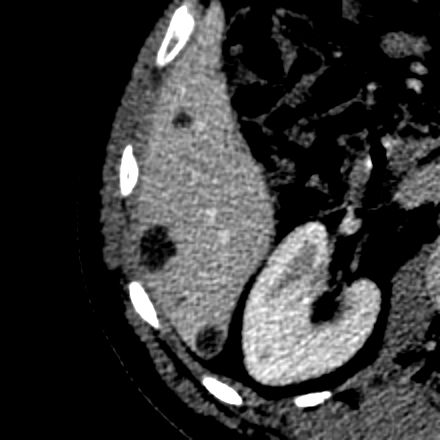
Liver CT, portal venous phase, enlarged axial view, liver window, W 180 L 90.
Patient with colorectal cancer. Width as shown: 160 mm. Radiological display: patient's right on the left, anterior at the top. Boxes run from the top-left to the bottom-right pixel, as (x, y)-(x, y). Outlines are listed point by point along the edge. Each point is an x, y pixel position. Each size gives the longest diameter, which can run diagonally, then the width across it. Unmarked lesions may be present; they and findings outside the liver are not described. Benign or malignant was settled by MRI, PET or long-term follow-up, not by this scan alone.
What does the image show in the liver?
Four marked liver lesions are seen on this slice. (1) Markedly hypoattenuating lesion, 1.7 x 1.4 cm, in the right lobe, inferiorly, outline (156, 226) (165, 228) (171, 234) (175, 253) (161, 271) (146, 271) (140, 265) (138, 257) (138, 238) (142, 232). (2) Round markedly hypoattenuating focal lesion, 1.1 x 0.9 cm, in the right hepatic lobe, in its inferior part, posteriorly, subcapsular, outline (208, 324) (215, 324) (221, 330) (221, 343) (215, 351) (202, 351) (196, 343) (198, 332). (3) 0.8 x 0.6 cm hypoattenuating lesion in the right lobe, inferiorly, within (174, 112)-(195, 127). (4) Hypoattenuating lesion, 0.5 cm, in the right lobe, inferiorly, posteriorly, outline (178, 296) (187, 298) (183, 307) (178, 307). Lesions 3 and 4 are too small to characterize.
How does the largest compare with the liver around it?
Lesion 1 measures about 10 HU relative to about 95 HU in the background liver. It is well circumscribed.
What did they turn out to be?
All of them proved benign.